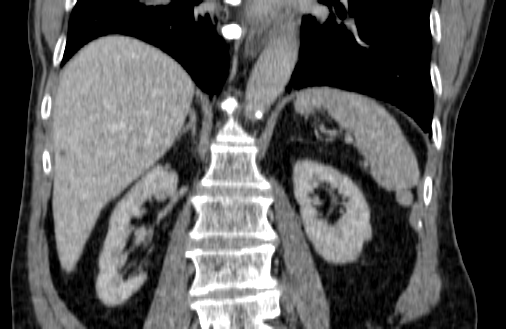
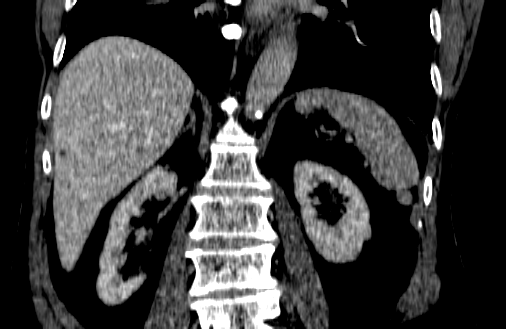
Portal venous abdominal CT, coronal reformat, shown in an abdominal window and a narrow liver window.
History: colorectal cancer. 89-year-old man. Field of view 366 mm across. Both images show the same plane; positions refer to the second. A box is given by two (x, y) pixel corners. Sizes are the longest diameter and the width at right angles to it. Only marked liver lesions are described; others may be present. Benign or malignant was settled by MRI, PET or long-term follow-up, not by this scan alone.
{"findings": "This plane shows a hypoattenuating focal lesion of about 0.7 cm in the right liver lobe.", "appearance": "It is under 1 cm, too small to characterize on CT.", "position": "Its bounding box is (59, 149)-(66, 157).", "impression": "Hypoattenuating focal lesion of 0.7 cm in the right liver lobe.", "outcome": "On further imaging or long-term follow-up, it proved benign."}